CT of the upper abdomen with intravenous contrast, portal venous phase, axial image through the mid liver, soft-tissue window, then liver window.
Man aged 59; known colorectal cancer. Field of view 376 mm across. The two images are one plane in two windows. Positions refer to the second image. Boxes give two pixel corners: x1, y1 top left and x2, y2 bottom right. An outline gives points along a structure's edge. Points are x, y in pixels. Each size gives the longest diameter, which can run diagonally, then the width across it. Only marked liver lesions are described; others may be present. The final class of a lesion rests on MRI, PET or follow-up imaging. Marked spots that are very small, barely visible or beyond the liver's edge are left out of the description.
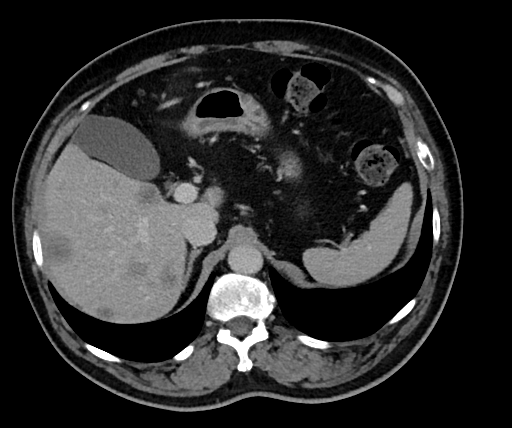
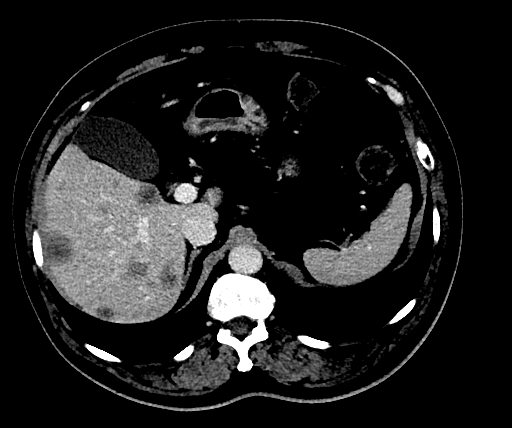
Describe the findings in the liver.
At least five marked liver lesions are seen on this slice. (1) 27 by 20 mm hypoattenuating lesion in the right lobe, within x1=47 y1=230 x2=73 y2=266. (2) 29 by 20 mm irregularly shaped heterogeneous lesion in the right liver lobe, posteriorly, mostly 45 to 65 HU, outline 173,258 175,258 175,260 171,266 171,270 176,273 176,284 166,289 147,285 148,279 158,284 161,283 159,265 162,261. (3) 17 by 16 mm hypoattenuating focal lesion in the right hepatic lobe, subcapsular, about 45 HU, within x1=138 y1=183 x2=160 y2=204. (4) Hypoattenuating lesion, 23 by 13 mm, about 60 HU, in the right hepatic lobe, posteriorly, within x1=120 y1=261 x2=147 y2=280. (5) Hypoattenuating focal lesion, 14 by 10 mm, about 45 HU, in the right liver lobe, posteriorly, subcapsular, within x1=95 y1=305 x2=113 y2=318.
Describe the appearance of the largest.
Lesion 1 measures about 50 HU relative to about 80 HU in the background liver.
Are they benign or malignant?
MRI, PET or follow-up imaging showed all of them to be malignant.